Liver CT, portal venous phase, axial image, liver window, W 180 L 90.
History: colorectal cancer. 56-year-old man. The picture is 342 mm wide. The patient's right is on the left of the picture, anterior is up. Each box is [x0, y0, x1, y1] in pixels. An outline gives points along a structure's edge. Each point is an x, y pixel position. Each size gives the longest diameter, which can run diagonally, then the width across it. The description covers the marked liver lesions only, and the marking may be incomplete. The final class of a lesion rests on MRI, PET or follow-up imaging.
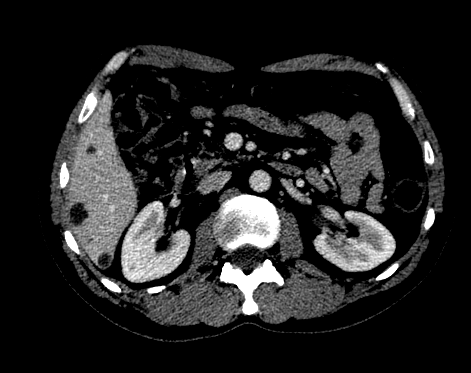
Findings: Four marked liver lesions are seen on this slice. (1) Markedly hypoattenuating lesion, 1.7 x 1.4 cm, in the right liver lobe, in its inferior part, outline 78,203 82,204 85,207 87,216 80,225 73,225 70,222 69,209 71,206. (2) Markedly hypoattenuating lesion, 1.1 x 0.9 cm, about 15 HU, in the right liver lobe, in its inferior part, posteriorly, subcapsular, outline 104,252 107,252 110,255 110,261 107,265 101,265 98,261 99,256. (3) 0.8 x 0.6 cm hypoattenuating lesion in the right lobe, in its inferior part, within [87, 146, 97, 153]. (4) Hypoattenuating lesion, 0.5 cm, in the right hepatic lobe, inferiorly, posteriorly, within [89, 238, 93, 243]. Lesions 3 and 4 are too small to characterize. Lesion 1 measures about 10 HU relative to about 95 HU in the background liver. It is well defined.
Summary: Multiple liver lesions in the right lobe, up to 1.7 cm here. All are hypoattenuating to the liver.
Final classification: All of them were benign.